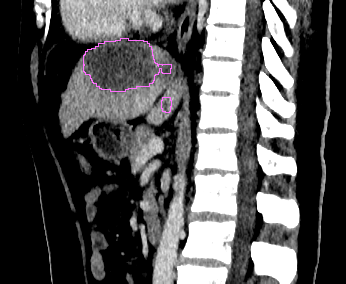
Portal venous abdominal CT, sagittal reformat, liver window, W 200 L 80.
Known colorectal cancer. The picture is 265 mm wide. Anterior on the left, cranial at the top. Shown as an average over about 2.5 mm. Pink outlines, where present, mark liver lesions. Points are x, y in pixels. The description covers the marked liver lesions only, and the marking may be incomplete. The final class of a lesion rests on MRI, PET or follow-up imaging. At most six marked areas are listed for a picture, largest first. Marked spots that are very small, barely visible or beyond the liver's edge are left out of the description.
This plane shows at least three marked areas in the liver. Areas 1 and 3 are parts of one outlined lesion. (1) 5.9 x 4.2 cm ovoid hypoattenuating lesion in the liver, at (120, 65). (2) 0.9 x 0.5 cm hypoattenuating lesion in the liver, with the plane passing through its left margin, at (166, 103). (3) Hypoattenuating lesion, 0.6 cm, in the liver, at (166, 68). Area 1's attenuation is about 35 HU; the background liver is about 85 HU. All of them were classed as malignant.